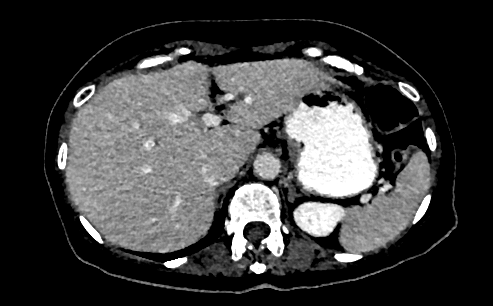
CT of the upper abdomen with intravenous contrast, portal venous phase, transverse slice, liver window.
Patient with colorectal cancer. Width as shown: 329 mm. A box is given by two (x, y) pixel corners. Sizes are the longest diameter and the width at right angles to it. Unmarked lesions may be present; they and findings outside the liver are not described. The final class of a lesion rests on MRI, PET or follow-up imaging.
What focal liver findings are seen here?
No focal liver lesion is marked on this slice. Liver attenuation is about 110 HU.